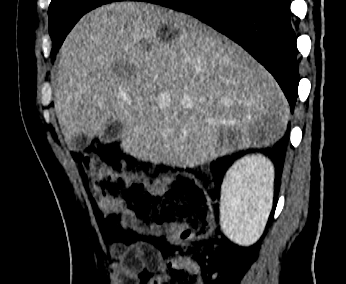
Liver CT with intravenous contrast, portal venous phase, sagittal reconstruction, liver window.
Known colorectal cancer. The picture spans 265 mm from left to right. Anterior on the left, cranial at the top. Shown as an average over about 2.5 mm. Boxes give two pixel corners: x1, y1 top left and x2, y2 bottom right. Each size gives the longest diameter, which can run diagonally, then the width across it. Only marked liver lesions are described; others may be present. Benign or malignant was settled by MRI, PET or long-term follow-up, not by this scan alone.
Description: Six marked liver lesions are seen on this plane. (1) 26 x 22 mm round hypoattenuating lesion in the right hepatic lobe, posteriorly, within x1=249 y1=114 x2=281 y2=142. (2) Hypoattenuating lesion, 18 x 16 mm, about 60 HU, in the right liver lobe, within x1=112 y1=58 x2=135 y2=79. (3) Ovoid hypoattenuating lesion, 18 x 13 mm, about 60 HU, in the right lobe, posteriorly, within x1=218 y1=127 x2=240 y2=143. (4) Hypoattenuating lesion, 16 x 14 mm, about 35 HU, in the right hepatic lobe, within x1=158 y1=24 x2=178 y2=41. (5) Hypoattenuating focal lesion, 14 x 13 mm, about 35 HU, in the right lobe, anteriorly, subcapsular, within x1=71 y1=130 x2=89 y2=148. (6) Hypoattenuating lesion, 10 x 7 mm, about 60 HU, in the right hepatic lobe, within x1=140 y1=39 x2=151 y2=49. Lesion 1's attenuation is about 60 HU; the background liver is about 80 HU.
Summary: Six liver lesions in the right lobe, the largest 26 mm on this plane. All are hypoattenuating to the liver.
Outcome: All of them were classed as malignant on MRI, PET or follow-up.